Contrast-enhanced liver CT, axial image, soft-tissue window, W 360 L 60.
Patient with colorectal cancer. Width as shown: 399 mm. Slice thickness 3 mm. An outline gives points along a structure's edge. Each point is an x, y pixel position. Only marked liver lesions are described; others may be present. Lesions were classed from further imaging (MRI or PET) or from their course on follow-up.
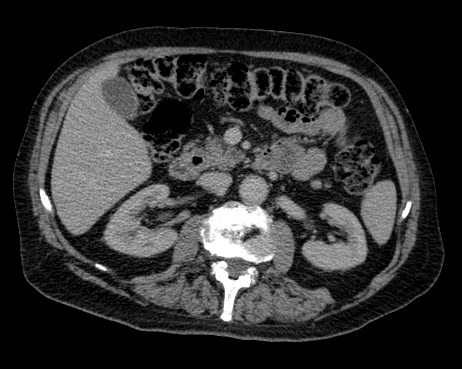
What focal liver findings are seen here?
No liver lesion is outlined on this slice.